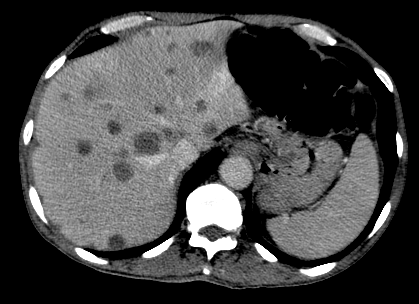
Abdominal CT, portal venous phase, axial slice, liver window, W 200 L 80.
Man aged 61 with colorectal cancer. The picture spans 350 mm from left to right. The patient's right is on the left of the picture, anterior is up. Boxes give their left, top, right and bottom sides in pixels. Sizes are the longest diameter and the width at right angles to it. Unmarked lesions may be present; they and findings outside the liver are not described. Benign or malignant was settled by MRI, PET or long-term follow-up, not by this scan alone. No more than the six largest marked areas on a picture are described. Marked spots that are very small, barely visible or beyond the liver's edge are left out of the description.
- Findings: This slice shows many marked lesions scattered through the liver. (1) 25 by 23 mm rounded hypoattenuating focal lesion in the liver, within left=132, top=132, right=160, bottom=156. (2) Ovoid heterogeneous lesion, 28 by 18 mm, mostly 40 to 70 HU, in the right lobe, within left=113, top=149, right=133, bottom=181. (3) 22 by 14 mm oval hypoattenuating lesion in the left hepatic lobe, about 50 HU, within left=190, top=40, right=215, bottom=57. (4) Hypoattenuating focal lesion, 18 by 14 mm, about 70 HU, in the right lobe, within left=83, top=86, right=103, bottom=102. (5) Hypoattenuating lesion, 16 by 14 mm, about 30 HU, in the right liver lobe, subcapsular, within left=107, top=234, right=126, bottom=250. (6) 15 by 13 mm rounded hypoattenuating focal lesion in the right liver lobe, about 35 HU, within left=76, top=140, right=91, bottom=155.
- Appearance: Lesion 1's attenuation is about 45 HU; the background liver is about 90 HU.
- Impression: Multiple liver lesions in both lobes, up to 28 mm here.
- Outcome: Those listed were malignant.